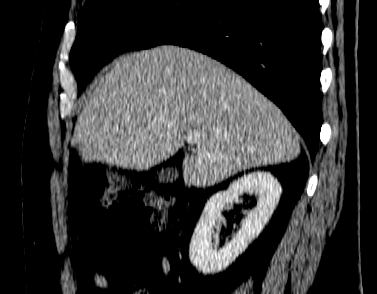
Portal venous CT of the liver, sagittal reformat, liver window, W 200 L 70.
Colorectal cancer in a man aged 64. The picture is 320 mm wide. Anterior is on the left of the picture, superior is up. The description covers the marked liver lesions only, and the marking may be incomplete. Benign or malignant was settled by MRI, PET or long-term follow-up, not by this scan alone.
{"findings": "No liver lesion is outlined on this plane. Liver attenuation is about 80 HU."}